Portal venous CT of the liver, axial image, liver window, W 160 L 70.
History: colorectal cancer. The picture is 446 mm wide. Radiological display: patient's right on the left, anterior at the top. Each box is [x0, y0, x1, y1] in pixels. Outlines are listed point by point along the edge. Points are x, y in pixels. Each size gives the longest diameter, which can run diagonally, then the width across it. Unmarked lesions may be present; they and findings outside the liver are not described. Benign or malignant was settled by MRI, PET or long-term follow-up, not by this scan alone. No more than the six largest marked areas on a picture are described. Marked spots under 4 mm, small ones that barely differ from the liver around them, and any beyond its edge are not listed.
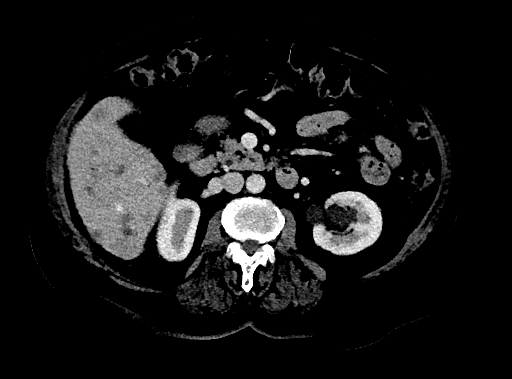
- Findings: This slice shows at least four marked liver lesions. (1) Hypoattenuating lesion, 2.0 x 1.0 cm, in the right liver lobe, outline 126,214 129,214 132,218 131,222 127,225 133,233 131,235 125,235 123,233 124,226 121,222 121,218 123,215. (2) 1.0 x 0.8 cm hypoattenuating focal lesion in the right liver lobe, about 50 HU, outline 87,186 92,186 95,189 95,192 93,195 89,195 86,192 85,188. (3) 0.8 x 0.6 cm hypoattenuating lesion in the right liver lobe, outline 121,166 124,167 124,172 119,174 117,171 118,168. (4) 0.5 cm hypoattenuating lesion in the right liver lobe, within [95, 232, 99, 236]. Lesion 4 is under 1 cm, too small to characterize on CT.
- Appearance: Lesion 1 has about 30 HU lower attenuation than the background liver (50 versus 80 HU).
- Impression: Multiple liver lesions in the right lobe, up to 2.0 cm here. All are hypoattenuating to the liver.
- Outcome: All of them proved malignant.